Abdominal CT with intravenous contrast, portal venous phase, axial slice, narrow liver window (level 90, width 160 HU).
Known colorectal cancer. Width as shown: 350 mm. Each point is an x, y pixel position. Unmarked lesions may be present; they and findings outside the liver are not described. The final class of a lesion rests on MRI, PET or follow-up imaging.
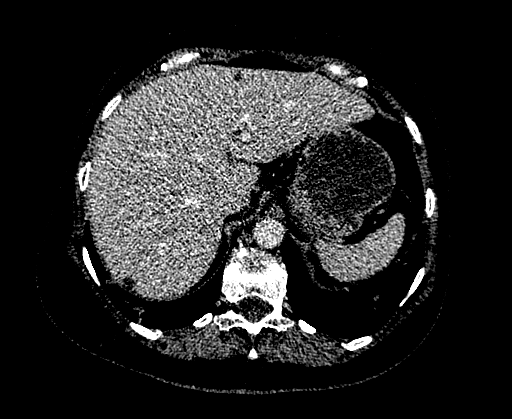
Description: Two marked liver lesions are seen on this slice. (1) Hypoattenuating focal lesion, 10 by 8 mm, in the right lobe, posteriorly, subcapsular, at (128, 282). (2) 7 mm hypoattenuating focal lesion in the left lobe, at (238, 76). Lesion 2 is too small to characterize.
Summary: Two liver lesions, one in each lobe, the larger 10 mm on this slice.
Outcome: Both were classed as benign on MRI, PET or follow-up.